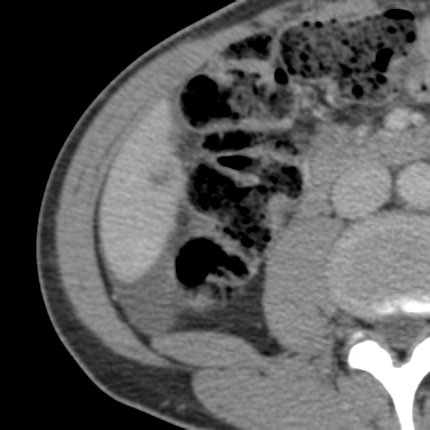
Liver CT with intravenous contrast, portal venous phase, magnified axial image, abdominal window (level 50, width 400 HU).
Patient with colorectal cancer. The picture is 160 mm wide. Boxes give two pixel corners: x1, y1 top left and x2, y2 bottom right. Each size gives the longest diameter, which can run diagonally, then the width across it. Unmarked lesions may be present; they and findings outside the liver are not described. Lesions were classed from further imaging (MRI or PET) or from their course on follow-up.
Findings: Rounded hypoattenuating lesion in the right liver lobe, about 11 by 9 mm. Its attenuation is about 50 HU; the adjacent liver is about 100 HU. Location on the image: x1=148 y1=166 x2=177 y2=189.
IMPRESSION: Rounded hypoattenuating lesion in the right liver lobe, up to 11 mm here.
Result of further work-up: It proved malignant.